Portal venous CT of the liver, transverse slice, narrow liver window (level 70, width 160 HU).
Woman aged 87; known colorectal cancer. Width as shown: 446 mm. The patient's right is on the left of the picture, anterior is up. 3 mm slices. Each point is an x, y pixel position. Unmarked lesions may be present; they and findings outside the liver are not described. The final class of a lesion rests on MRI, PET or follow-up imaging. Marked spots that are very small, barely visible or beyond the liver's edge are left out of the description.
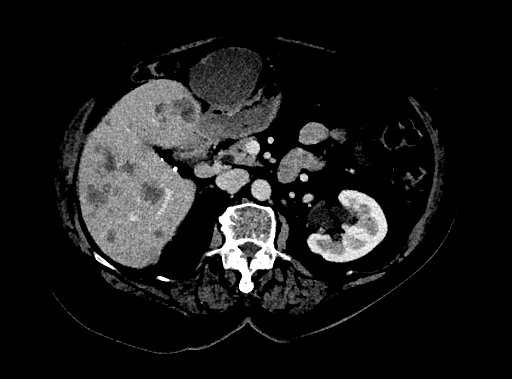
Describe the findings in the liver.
This slice shows at least nine marked areas in the liver.
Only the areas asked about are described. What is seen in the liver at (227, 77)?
Markedly hypoattenuating lesion mainly in the left lobe, extending to the liver capsule, about 65 by 51 mm. Its attenuation is about 20 HU; the background liver is about 80 HU. It proved malignant.
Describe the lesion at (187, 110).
Oval hypoattenuating lesion in the liver, about 21 by 14 mm. It measures about 45 HU relative to about 75 HU in the background liver. It was classed as malignant.
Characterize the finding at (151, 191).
Oval hypoattenuating lesion in the right hepatic lobe, about 20 by 14 mm. It measures about 45 HU relative to about 85 HU in the background liver. It was classed as malignant.